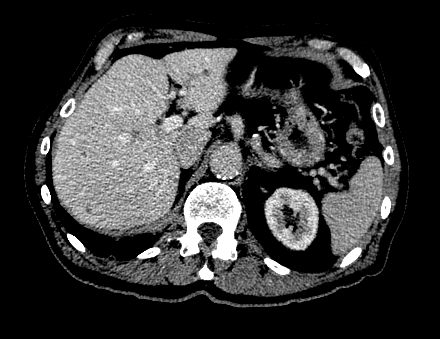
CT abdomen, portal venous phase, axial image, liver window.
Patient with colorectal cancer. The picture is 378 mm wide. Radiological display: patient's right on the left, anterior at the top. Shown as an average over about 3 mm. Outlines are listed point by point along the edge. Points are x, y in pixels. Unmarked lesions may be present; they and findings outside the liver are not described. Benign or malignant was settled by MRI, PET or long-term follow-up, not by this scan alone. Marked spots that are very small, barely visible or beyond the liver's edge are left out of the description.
Liver: There is an oval hypoattenuating lesion in the left liver lobe, measuring about 10 x 7 mm. It has about 35 HU lower attenuation than the background liver (115 versus 150 HU). Its edge follows (206, 68) (209, 73) (208, 76) (198, 75) (202, 69).
Conclusion: Oval hypoattenuating lesion in the left liver lobe, 10 mm on this slice.
Final class: It proved benign.